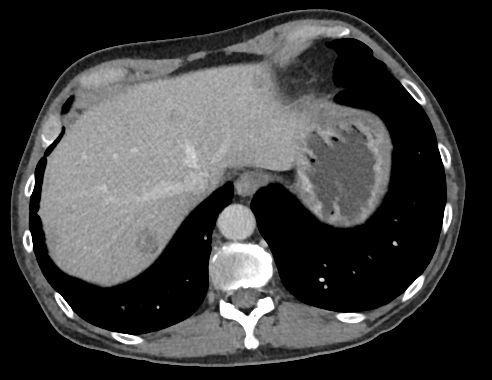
CT abdomen, portal venous phase, axial, coronal and sagittal views through a lesion, soft-tissue window, W 400 L 50.
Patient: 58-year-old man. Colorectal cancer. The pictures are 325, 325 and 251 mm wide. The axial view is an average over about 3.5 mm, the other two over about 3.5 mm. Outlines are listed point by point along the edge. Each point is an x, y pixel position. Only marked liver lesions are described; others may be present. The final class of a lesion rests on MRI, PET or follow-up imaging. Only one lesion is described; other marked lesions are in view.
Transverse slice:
Heterogeneous focal lesion in the right lobe, about 22 x 19 mm. Most of it measures between 50 and 75 HU, relative to about 90 HU in the adjacent liver. Its edge follows 141,224 155,230 159,238 159,249 153,254 139,254 132,249 131,236 133,230.
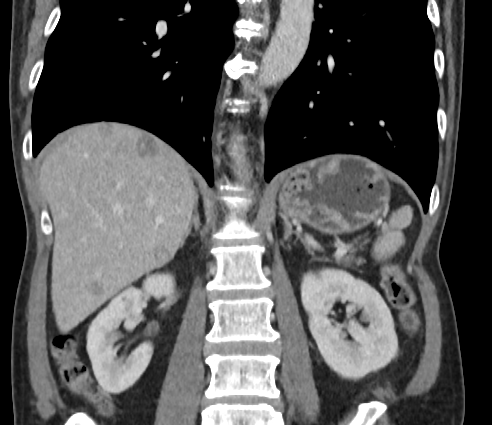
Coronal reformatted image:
18 x 16 mm. Its outline runs through 140,133 148,133 148,135 152,138 156,138 159,153 157,157 141,157 134,150 133,146.
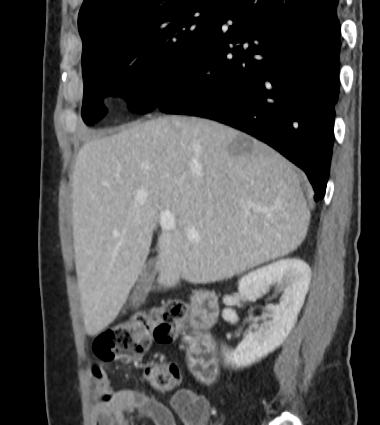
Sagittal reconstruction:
20 x 16 mm. Its outline runs through 238,133 249,136 255,146 253,147 251,154 247,157 227,157 225,146 227,142 230,141 231,136 235,136.
Conclusion: Over all its slices, the lesion spans 20 mm transverse, 22 mm anteroposterior and 17 mm craniocaudal, volume about 3.1 mL.
Final classification: Malignant lesion.